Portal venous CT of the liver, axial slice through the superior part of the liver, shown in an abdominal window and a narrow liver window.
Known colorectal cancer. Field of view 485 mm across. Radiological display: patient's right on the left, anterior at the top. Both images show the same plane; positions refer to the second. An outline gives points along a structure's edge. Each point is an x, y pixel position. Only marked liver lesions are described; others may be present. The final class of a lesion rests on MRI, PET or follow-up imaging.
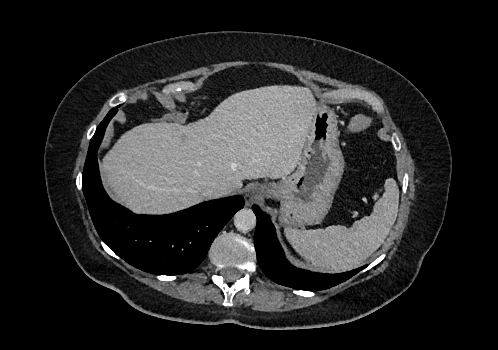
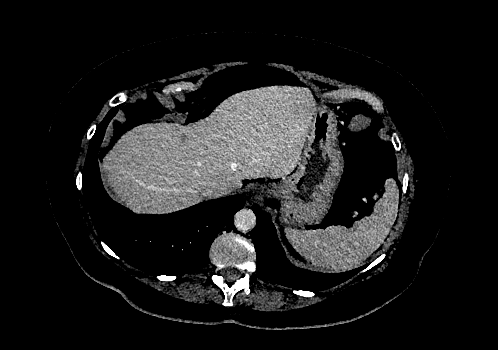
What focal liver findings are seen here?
There is a hypoattenuating lesion in the liver, measuring about 9 x 6 mm.
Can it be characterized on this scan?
It is too small to characterize.
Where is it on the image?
Its outline runs through 182,134 186,135 186,138 184,140 184,142 181,140 181,135.
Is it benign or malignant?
MRI, PET or follow-up imaging showed it to be benign.